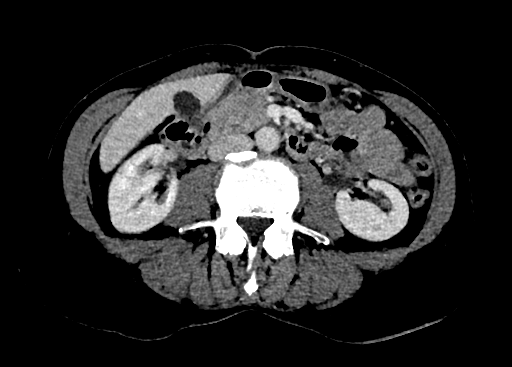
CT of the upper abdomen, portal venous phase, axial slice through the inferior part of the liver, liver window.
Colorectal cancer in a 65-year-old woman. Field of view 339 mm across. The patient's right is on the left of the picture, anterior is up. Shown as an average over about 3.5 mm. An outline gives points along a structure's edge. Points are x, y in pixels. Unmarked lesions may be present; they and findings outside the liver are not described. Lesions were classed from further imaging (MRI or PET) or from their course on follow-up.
FINDINGS: There is an ovoid markedly hypoattenuating focal lesion in the liver, measuring about 20 x 14 mm. It has about 100 HU lower attenuation than the background liver (10 versus 110 HU). It is well defined. Outline: 180,91 188,91 198,98 200,104 200,111 198,113 182,112 173,105 174,96.
Summary: Ovoid markedly hypoattenuating focal lesion of 20 mm in the liver.
Outcome: Benign lesion.